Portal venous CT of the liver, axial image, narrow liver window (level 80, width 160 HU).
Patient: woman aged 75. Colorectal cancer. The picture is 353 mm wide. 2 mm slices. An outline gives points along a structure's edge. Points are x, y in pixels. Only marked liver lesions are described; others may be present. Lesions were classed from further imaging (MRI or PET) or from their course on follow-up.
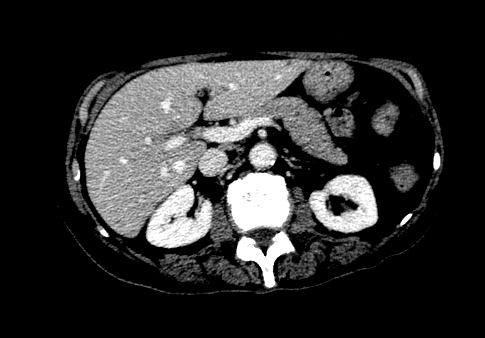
FINDINGS: Hypoattenuating lesion in the left liver lobe, about 4 mm. It is too small to characterize. Outline: (287, 60) (290, 60) (290, 64) (287, 64).
Impression: Hypoattenuating lesion of 4 mm in the left liver lobe.
Outcome: MRI, PET or follow-up imaging showed it to be benign.